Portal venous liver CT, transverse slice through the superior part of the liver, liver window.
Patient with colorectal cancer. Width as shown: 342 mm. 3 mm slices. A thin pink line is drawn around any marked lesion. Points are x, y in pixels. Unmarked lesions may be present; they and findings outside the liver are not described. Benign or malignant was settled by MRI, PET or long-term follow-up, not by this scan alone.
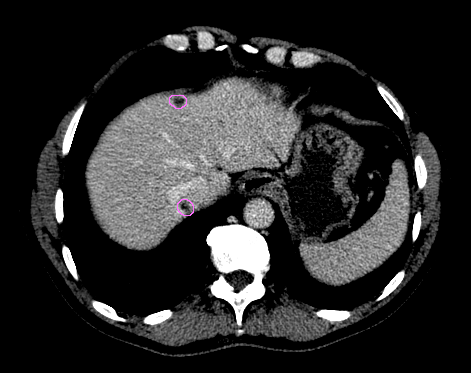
{"findings": "Two focal liver lesions are marked on this slice. (1) Hypoattenuating lesion, 9 mm, in the liver, at (185, 207). (2) 9 by 6 mm hypoattenuating focal lesion in the liver, at (177, 101).", "appearance": "They are under 1 cm, too small to characterize on CT.", "impression": "Two liver lesions, the larger 9 mm on this slice.", "outcome": "MRI, PET or follow-up imaging showed both to be benign."}